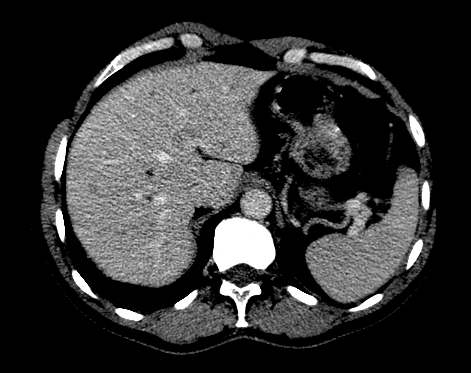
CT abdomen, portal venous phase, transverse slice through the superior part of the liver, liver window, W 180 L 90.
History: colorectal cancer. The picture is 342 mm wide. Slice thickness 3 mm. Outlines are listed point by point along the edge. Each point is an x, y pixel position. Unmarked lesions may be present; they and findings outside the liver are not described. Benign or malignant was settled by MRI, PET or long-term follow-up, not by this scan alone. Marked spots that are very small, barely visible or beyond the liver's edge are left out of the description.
Liver: At least two marked liver lesions are seen on this slice. (1) Hypoattenuating lesion, 6 mm, in the right lobe, outline (149, 169) (152, 169) (154, 171) (152, 176) (146, 174) (146, 171). (2) Hypoattenuating lesion, 6 mm, in the liver, outline (193, 88) (196, 89) (196, 93) (190, 94) (191, 89). They are too small to characterize.
Impression: Multiple liver lesions, up to 6 mm here.
Outcome: Both were classed as benign on MRI, PET or follow-up.